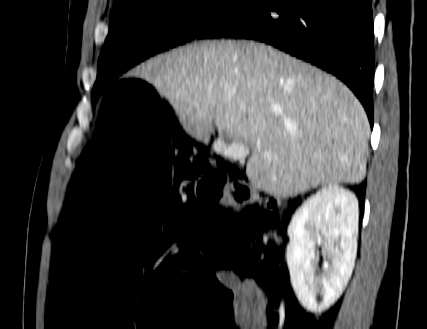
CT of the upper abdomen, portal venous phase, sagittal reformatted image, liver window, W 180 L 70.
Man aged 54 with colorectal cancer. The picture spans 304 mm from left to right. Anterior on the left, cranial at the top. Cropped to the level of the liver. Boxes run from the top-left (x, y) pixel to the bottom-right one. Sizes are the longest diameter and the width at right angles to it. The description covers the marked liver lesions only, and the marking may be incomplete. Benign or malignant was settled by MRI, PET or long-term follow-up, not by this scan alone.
Liver: No focal lesion was marked in the liver shown. The liver measures about 95 HU.